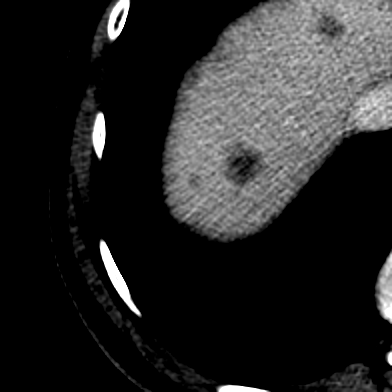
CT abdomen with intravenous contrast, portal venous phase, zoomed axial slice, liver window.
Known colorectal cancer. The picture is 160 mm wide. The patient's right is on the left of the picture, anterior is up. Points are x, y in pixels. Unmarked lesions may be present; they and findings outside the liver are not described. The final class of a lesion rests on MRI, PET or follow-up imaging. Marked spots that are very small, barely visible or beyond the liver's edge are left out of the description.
Findings: At least two marked liver lesions are seen on this slice. (1) 21 by 16 mm heterogeneous lesion in the right hepatic lobe, at (242, 166). (2) Hypoattenuating lesion, 9 mm, in the liver, at (331, 28). Lesion 2 is under 1 cm, too small to characterize on CT. Most of lesion 1 measures between 40 and 70 HU, relative to about 105 HU in the background liver.
IMPRESSION: Multiple liver lesions, up to 21 mm here.
Outcome: MRI, PET or follow-up imaging showed both to be benign.